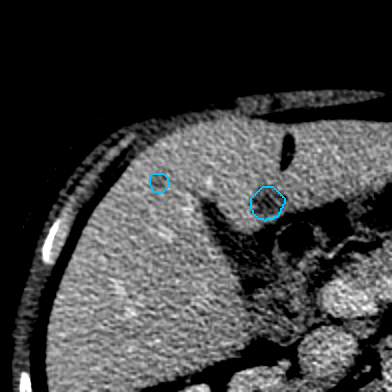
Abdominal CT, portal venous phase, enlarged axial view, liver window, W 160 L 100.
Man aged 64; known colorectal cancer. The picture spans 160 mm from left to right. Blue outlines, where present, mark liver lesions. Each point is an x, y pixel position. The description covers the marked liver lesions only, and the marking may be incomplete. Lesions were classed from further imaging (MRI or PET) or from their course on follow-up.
- Findings: Two marked liver lesions are seen on this slice. (1) 13 x 12 mm hypoattenuating focal lesion in the liver, at (266, 204). (2) 5 mm hypoattenuating lesion in the right hepatic lobe, at (159, 182). Lesion 2 is under 1 cm, too small to characterize on CT.
- Appearance: Lesion 1's attenuation is about 50 HU; the background liver is about 100 HU.
- Impression: Two liver lesions, the larger 13 mm on this slice.
- Outcome: Both were classed as benign on MRI, PET or follow-up.